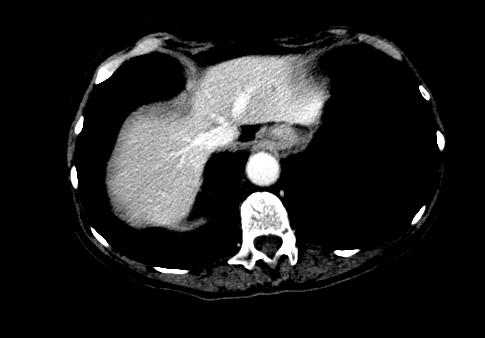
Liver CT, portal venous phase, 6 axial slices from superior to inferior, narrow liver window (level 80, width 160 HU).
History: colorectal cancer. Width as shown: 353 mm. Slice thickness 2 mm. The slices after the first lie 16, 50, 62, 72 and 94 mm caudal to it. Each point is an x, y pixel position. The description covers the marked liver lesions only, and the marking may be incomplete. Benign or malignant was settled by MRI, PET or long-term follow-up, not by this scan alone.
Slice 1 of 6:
No focal lesion was marked in the liver shown. Liver attenuation is about 115 HU.
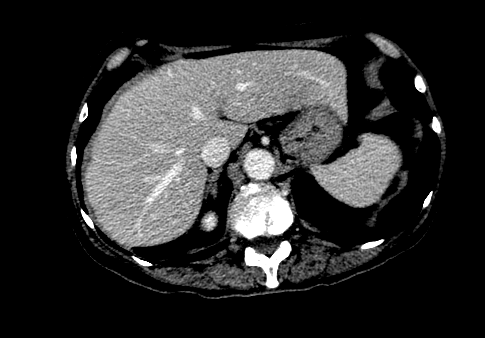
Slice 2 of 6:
No focal lesion was marked in the liver shown. Liver attenuation is about 100 HU.
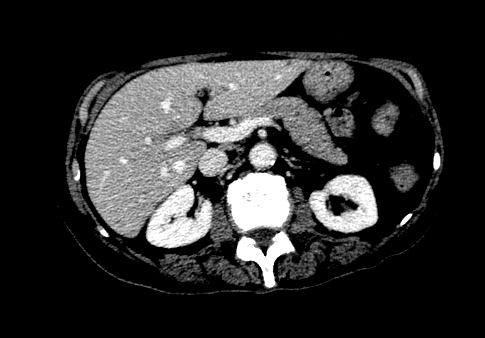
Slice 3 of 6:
A hypoattenuating focal lesion is seen in the left lobe; it measures about 4 mm on this slice. It is under 1 cm, too small to characterize on CT. Location on the image: (288, 61). On further imaging or long-term follow-up, it proved benign.
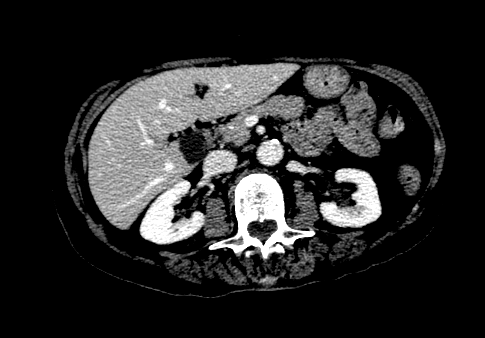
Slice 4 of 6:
Markedly hypoattenuating lesion in the liver, about 25 by 21 mm. It has about 90 HU lower attenuation than the background liver (10 versus 100 HU). It proved to be benign.
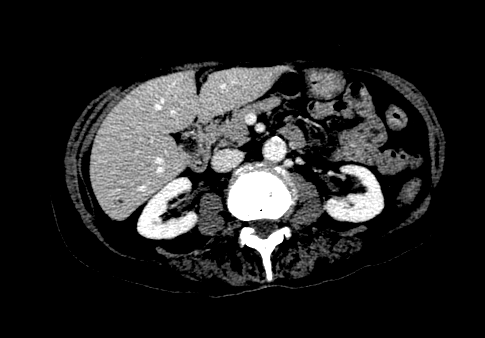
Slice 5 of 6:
This slice shows two marked liver lesions. (1) 12 by 11 mm markedly hypoattenuating lesion in the liver, with the slice passing through its inferior margin, at (190, 146). (2) Hypoattenuating focal lesion, 5 mm, in the right liver lobe, posteriorly, at (120, 201). Lesion 2 is too small to characterize. Lesion 1 measures about 15 HU relative to about 85 HU in the adjacent liver. It is well defined. Both proved benign.
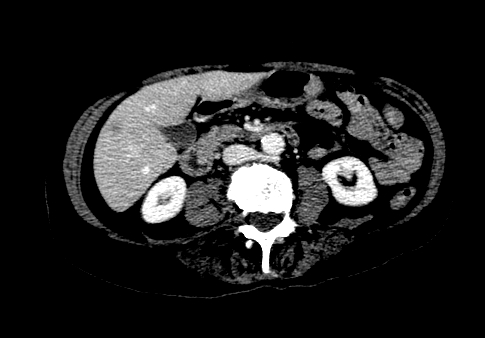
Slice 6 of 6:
Hypoattenuating lesion in the right liver lobe, in its inferior part, about 8 mm. It lies at (116, 128). It proved malignant.
Impression: Four marked liver lesions are seen on these slices in both lobes. Over all its slices, the largest spans 21 mm transverse, 25 mm anteroposterior and 20 mm craniocaudal, volume about 4.3 mL.
Outcome: One proved malignant and three benign.